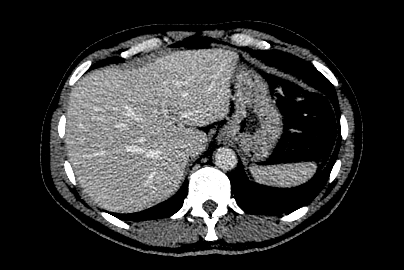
Portal venous CT of the liver, axial image, narrow liver window (level 80, width 200 HU).
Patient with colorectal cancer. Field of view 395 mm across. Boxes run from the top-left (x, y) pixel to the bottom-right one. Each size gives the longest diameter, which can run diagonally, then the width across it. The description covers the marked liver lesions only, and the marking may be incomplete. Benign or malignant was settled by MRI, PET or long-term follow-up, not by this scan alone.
{"findings": "No liver lesion is outlined on this slice."}